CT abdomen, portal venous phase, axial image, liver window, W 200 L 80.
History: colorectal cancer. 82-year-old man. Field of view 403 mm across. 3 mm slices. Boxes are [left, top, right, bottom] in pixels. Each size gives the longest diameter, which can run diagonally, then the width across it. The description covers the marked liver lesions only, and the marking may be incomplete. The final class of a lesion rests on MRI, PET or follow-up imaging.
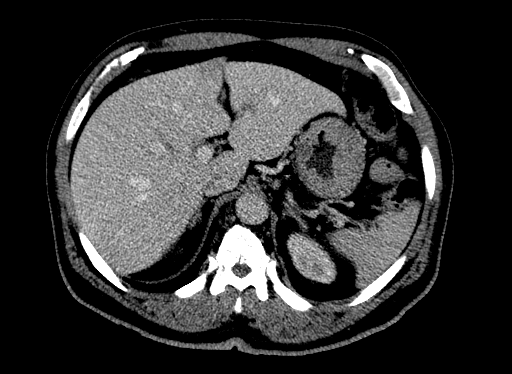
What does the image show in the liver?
A mildly hypoattenuating lesion is seen in the left hepatic lobe, subcapsular; it measures about 20 x 18 mm on this slice.
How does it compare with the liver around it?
It measures about 80 HU relative to about 95 HU in the background liver.
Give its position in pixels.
Position: [198, 57, 221, 80].
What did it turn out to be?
Benign lesion.